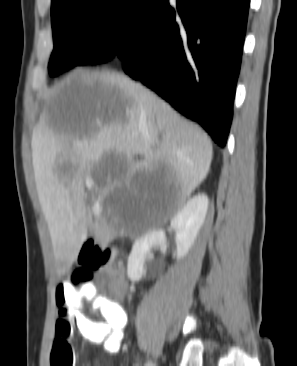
CT of the upper abdomen, portal venous phase, sagittal reformatted image, soft-tissue window.
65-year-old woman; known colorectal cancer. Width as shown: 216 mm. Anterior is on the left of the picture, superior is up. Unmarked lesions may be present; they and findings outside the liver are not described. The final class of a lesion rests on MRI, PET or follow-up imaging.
Liver: Heterogeneous mass lesion mostly in the right hepatic lobe, about 13.2 x 8.3 cm. Most of it measures between 25 and 65 HU, relative to about 105 HU in the background liver. Its center has lower attenuation than its periphery.
Conclusion: Heterogeneous mass lesion mostly in the right hepatic lobe, up to 13.2 cm here.
Final classification: Malignant lesion.